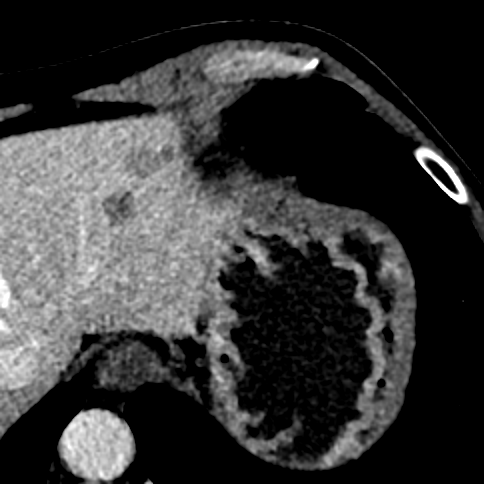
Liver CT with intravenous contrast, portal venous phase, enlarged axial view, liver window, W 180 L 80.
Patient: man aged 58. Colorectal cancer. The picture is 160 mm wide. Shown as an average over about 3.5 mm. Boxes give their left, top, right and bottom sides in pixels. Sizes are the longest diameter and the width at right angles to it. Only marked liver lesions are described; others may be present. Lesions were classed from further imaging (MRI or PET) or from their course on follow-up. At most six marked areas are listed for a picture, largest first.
Liver: Two focal liver lesions are marked on this slice. (1) 20 by 14 mm oval hypoattenuating lesion in the left liver lobe, within left=118, top=134, right=173, bottom=179. (2) Round hypoattenuating lesion, 16 by 14 mm, in the left hepatic lobe, within left=96, top=188, right=143, bottom=233. Lesion 1 measures about 80 HU relative to about 100 HU in the background liver.
Conclusion: Two liver lesions in the left lobe, the larger 20 mm on this slice.
Final class: Both proved malignant.